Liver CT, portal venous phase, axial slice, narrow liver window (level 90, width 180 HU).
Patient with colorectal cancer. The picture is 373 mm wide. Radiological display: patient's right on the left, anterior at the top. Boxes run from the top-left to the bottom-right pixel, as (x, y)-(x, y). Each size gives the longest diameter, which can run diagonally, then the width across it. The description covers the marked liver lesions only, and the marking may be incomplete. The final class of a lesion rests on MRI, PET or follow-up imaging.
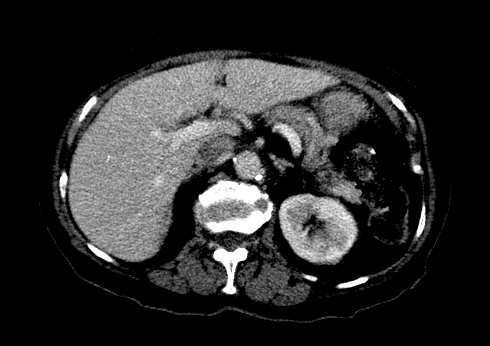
Liver: No liver lesion was outlined on this slice.